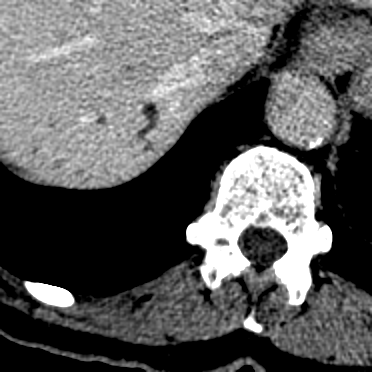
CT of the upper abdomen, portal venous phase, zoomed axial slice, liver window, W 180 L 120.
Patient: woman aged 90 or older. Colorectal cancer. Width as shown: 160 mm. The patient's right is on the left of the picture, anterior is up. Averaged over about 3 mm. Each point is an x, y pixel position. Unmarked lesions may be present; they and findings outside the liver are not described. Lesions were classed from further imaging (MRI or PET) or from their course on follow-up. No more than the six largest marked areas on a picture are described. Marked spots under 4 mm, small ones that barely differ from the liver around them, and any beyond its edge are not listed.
FINDINGS: At least two marked liver lesions are seen on this slice. (1) Lobulated or irregular hypoattenuating lesion, 22 by 8 mm, in the right lobe, at (151, 111). (2) 6 by 3 mm hypoattenuating focal lesion in the right liver lobe, at (100, 120). Lesion 2 is too small to characterize on this CT alone. Lesion 1's attenuation is about 70 HU; the background liver is about 145 HU. It is well circumscribed.
IMPRESSION: Multiple liver lesions in the right lobe, up to 22 mm here.
Final class: Both proved benign.